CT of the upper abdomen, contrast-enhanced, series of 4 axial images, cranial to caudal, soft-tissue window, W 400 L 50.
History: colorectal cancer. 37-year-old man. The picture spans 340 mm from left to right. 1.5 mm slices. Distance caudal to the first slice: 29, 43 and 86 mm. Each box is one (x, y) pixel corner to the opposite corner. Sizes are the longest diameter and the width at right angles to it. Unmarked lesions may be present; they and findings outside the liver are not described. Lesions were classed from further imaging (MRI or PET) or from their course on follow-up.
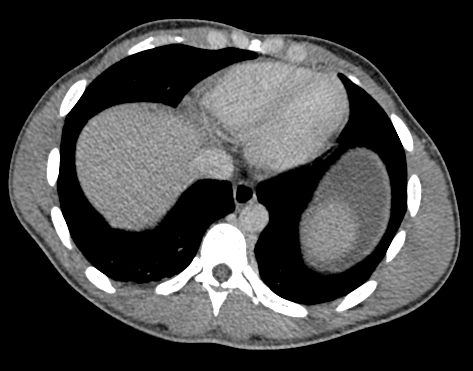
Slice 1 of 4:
No liver lesion is outlined on this slice. Liver attenuation is about 85 HU.
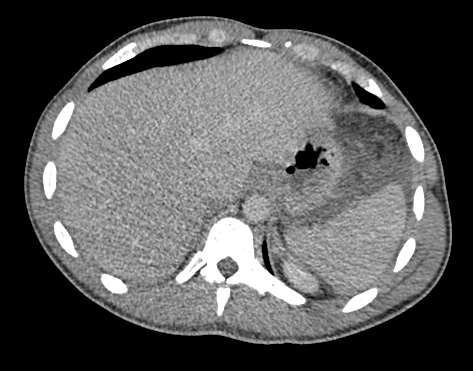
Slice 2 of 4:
No focal liver lesion is marked on this slice. The liver measures about 90 HU.
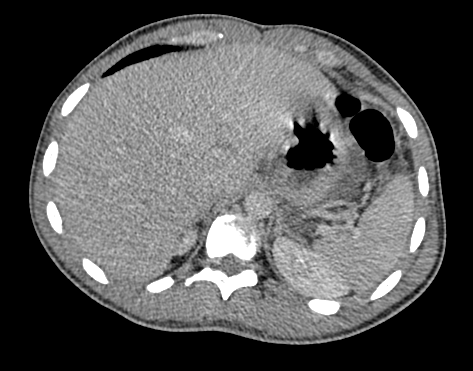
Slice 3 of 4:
No liver lesion was outlined on this slice. The liver measures about 90 HU.
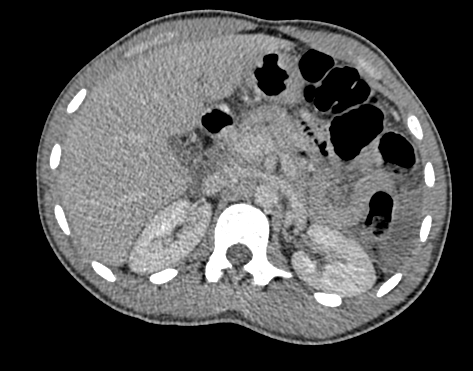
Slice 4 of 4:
No focal lesion was marked in the liver shown. The liver measures about 85 HU.
Summary: No focal liver lesion, benign or malignant, was marked in this scan.